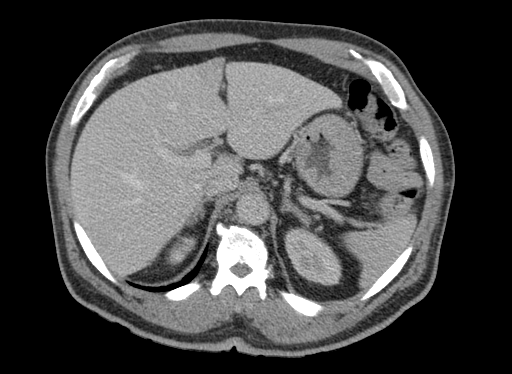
CT of the upper abdomen with intravenous contrast, portal venous phase, three planes through one lesion, soft-tissue window, W 400 L 40.
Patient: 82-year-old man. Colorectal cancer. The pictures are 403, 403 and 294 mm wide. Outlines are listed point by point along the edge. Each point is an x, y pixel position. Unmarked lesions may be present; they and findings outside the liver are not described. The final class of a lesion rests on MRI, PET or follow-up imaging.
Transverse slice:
There is a rounded mildly hypoattenuating lesion in the left hepatic lobe, measuring about 21 x 19 mm. It has about 10 HU lower attenuation than the background liver (85 versus 95 HU). Its outline runs through 215,61 220,61 222,66 222,72 218,84 215,86 210,86 207,85 201,79 198,73 198,68 202,65 206,65.
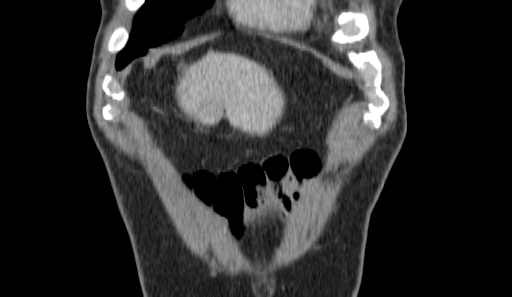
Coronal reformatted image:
20 x 10 mm. Outline: 207,102 220,102 220,108 222,110 218,113 199,113 199,104 206,104.
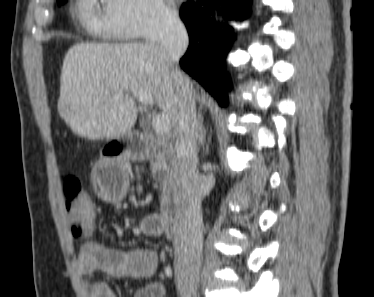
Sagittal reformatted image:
22 x 10 mm. Its outline runs through 60,102 72,102 73,104 80,105 77,107 78,108 86,110 82,110 81,113 62,113 62,109 59,108 58,105.
Conclusion: Over all its slices, the lesion spans 20 mm transverse, 24 mm anteroposterior and 10 mm craniocaudal, volume about 2 mL.
Final class: Benign.